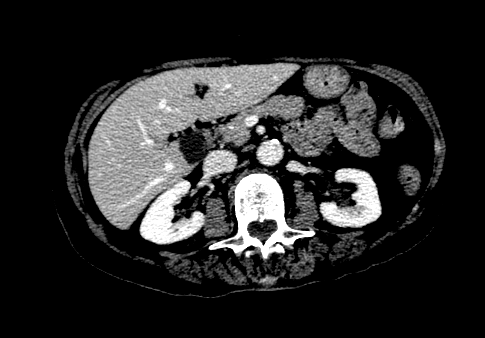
Liver CT with intravenous contrast, portal venous phase, axial, coronal and sagittal views through a lesion, liver window.
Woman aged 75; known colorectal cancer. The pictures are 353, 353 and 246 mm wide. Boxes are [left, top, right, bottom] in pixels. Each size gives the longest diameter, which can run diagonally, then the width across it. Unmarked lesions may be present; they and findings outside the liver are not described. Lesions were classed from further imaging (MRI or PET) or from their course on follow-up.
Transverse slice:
Markedly hypoattenuating focal lesion in the liver, about 2.5 x 2.1 cm. It has about 90 HU lower attenuation than the background liver (10 versus 100 HU). It lies within [180, 130, 206, 163].
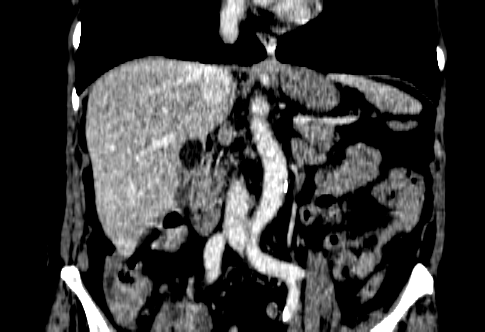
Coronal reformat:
2.2 x 1.8 cm. Position: [181, 140, 206, 166].
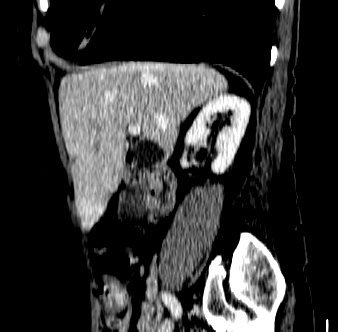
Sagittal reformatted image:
2.2 x 2.0 cm. Position: [132, 140, 163, 166].
IMPRESSION: Over all slices, the lesion is 2.1 x 2.5 x 2.0 cm in extent (transverse x anteroposterior x craniocaudal), about 4.3 mL.
Outcome: Benign.